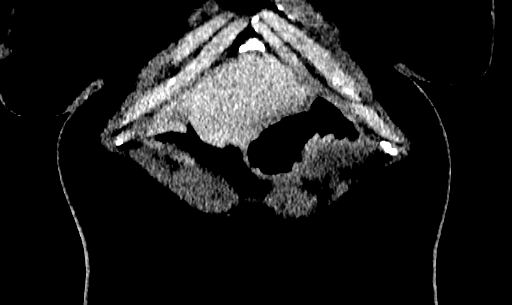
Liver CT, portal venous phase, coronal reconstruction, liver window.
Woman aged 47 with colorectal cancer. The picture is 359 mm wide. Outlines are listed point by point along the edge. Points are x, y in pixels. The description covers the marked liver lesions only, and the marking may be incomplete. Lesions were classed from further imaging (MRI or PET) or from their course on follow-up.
Liver: There is a rounded hypoattenuating focal lesion in the liver, measuring about 12 x 11 mm. Its attenuation is about 75 HU; the background liver is about 105 HU. Outline: (172, 108) (183, 108) (187, 117) (182, 121) (171, 121) (170, 117).
Impression: Rounded hypoattenuating focal lesion of 12 mm in the liver.
Final classification: Benign.